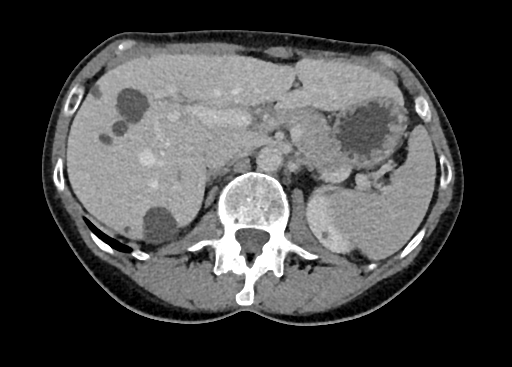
Abdominal CT with intravenous contrast, portal venous phase, three planes through one lesion, soft-tissue window, W 360 L 60.
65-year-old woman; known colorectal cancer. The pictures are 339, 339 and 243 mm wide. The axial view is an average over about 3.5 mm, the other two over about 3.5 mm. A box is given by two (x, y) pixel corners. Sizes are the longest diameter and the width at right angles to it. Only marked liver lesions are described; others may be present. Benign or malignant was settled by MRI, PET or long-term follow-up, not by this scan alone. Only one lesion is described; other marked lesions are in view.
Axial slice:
There is a markedly hypoattenuating lesion in the right lobe, posteriorly, subcapsular, measuring about 2.3 x 2.1 cm. Its attenuation is about 10 HU; the background liver is about 110 HU. It is well defined. Its bounding box is (144, 207)-(176, 240).
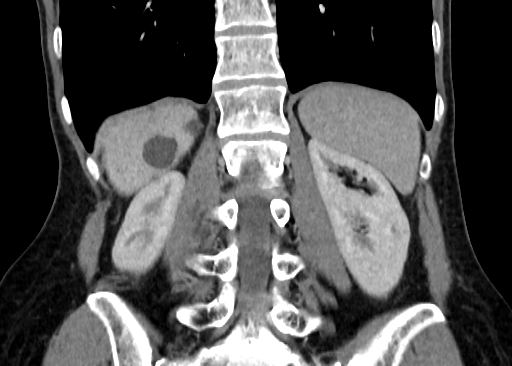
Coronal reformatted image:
2.6 x 2.5 cm. Its bounding box is (144, 132)-(177, 168).
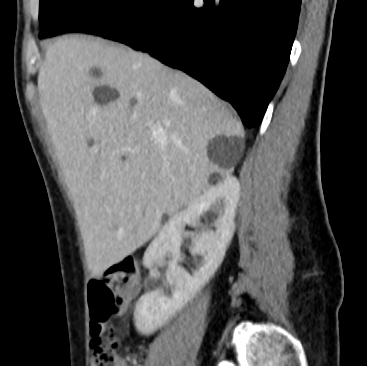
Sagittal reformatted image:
2.6 x 2.6 cm. Position: (206, 132)-(243, 168).
IMPRESSION: Over all slices, the lesion is 2.3 x 2.5 x 2.4 cm in extent (transverse x anteroposterior x craniocaudal), about 6 mL.
Outcome: It was classed as benign on MRI, PET or follow-up.